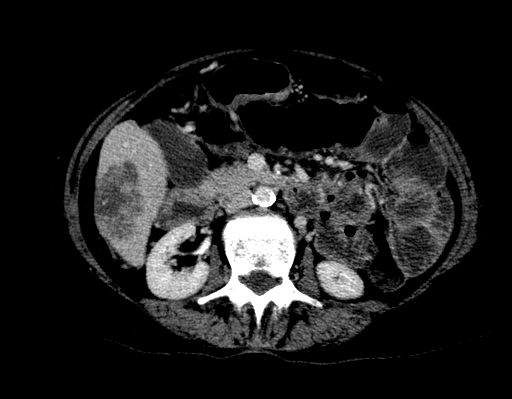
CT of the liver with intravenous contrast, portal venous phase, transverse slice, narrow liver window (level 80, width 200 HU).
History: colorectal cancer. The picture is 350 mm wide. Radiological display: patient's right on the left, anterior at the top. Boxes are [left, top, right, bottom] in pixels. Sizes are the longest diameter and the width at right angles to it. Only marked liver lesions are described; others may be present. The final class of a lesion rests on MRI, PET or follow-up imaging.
Description: Heterogeneous lesion in the right lobe, extending to the liver capsule, about 52 x 33 mm. Most of it measures between 35 and 65 HU, relative to about 100 HU in the background liver. Its bounding box is [95, 163, 142, 238].
IMPRESSION: Heterogeneous lesion in the right lobe, 52 mm on this slice.
Outcome: It proved malignant.